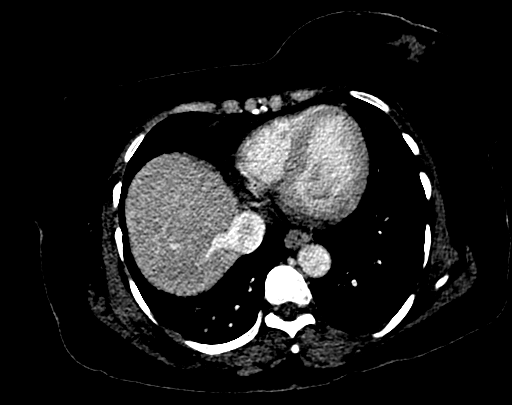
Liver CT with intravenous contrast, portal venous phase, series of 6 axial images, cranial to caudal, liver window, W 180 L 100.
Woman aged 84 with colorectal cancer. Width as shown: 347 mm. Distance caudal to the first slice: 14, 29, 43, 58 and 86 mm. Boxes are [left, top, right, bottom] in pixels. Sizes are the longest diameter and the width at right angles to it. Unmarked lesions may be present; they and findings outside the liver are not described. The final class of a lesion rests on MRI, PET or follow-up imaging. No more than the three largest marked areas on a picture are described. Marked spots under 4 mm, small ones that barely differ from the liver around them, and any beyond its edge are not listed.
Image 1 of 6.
No focal lesion was marked in the liver shown.
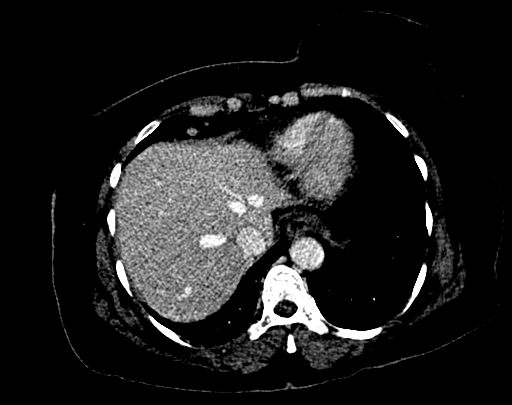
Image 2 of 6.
No focal lesion was marked in the liver shown.
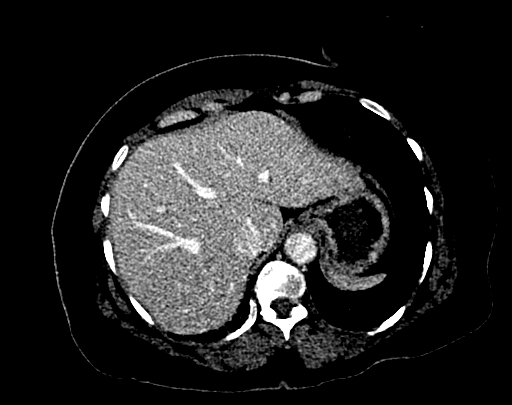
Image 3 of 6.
No focal liver lesion is marked on this slice.
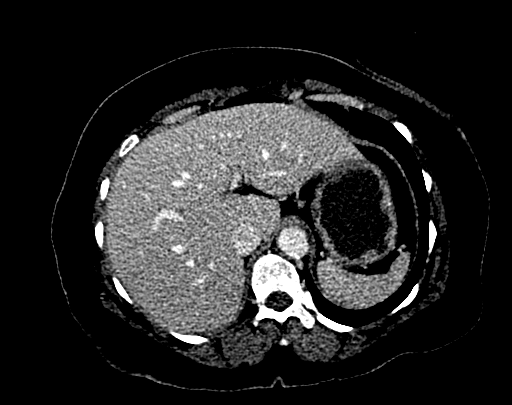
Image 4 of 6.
No focal lesion was marked in the liver shown.
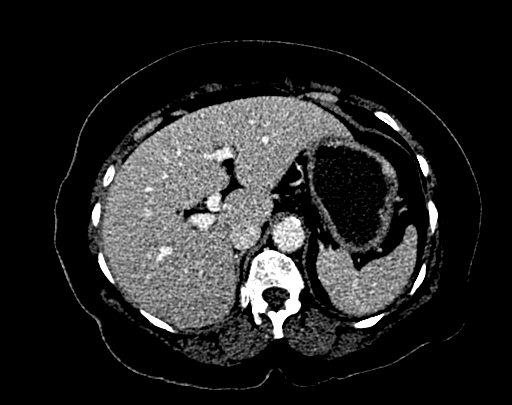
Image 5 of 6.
No focal lesion was marked in the liver shown.
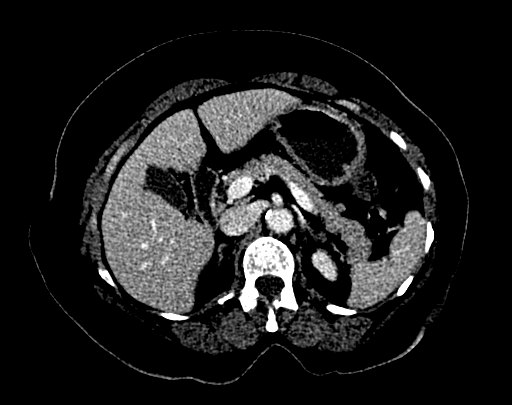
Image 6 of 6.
No focal lesion was marked in the liver shown.
Impression: No focal liver lesion is marked in this scan.